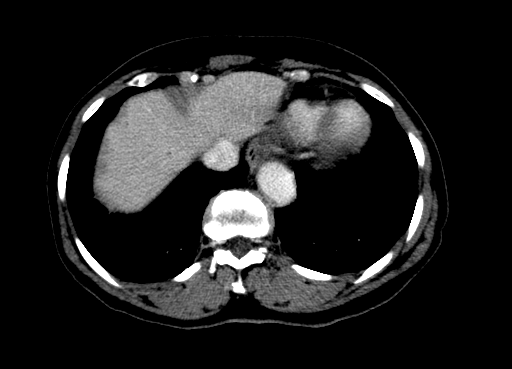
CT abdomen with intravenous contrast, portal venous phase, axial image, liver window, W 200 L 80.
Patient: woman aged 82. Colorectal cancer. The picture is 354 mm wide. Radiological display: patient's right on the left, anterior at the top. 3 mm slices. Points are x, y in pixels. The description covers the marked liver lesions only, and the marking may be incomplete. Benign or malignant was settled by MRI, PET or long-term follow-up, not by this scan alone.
This slice shows a hypoattenuating focal lesion of about 5 x 3 mm in the right hepatic lobe, near the hepatic dome. It is too small to characterize. It lies at (168, 153). On further imaging or long-term follow-up, it proved benign.